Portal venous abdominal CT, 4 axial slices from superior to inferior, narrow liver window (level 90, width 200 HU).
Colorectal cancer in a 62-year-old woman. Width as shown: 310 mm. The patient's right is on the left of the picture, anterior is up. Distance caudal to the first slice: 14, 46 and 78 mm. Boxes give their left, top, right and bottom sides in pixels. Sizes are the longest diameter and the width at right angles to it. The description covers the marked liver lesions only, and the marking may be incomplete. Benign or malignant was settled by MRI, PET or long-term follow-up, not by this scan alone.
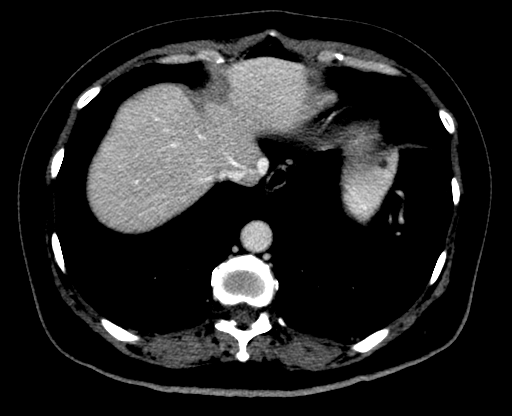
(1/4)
Hypoattenuating focal lesion in the left hepatic lobe, near the dome, about 7 x 5 mm. It is too small to characterize. Its bounding box is left=378, top=159, right=386, bottom=169.
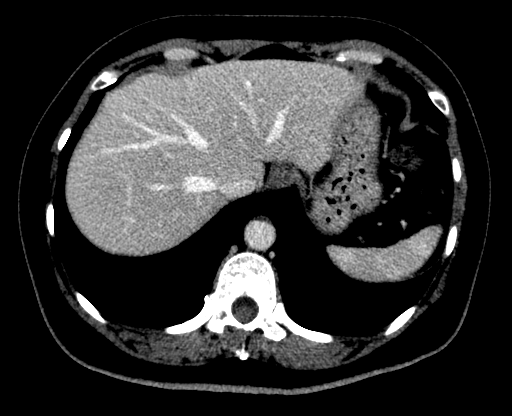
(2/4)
No liver lesion is outlined on this slice. The liver measures about 115 HU.
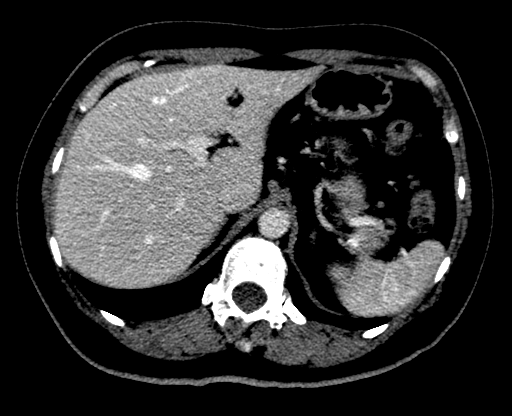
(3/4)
No focal lesion was marked in the liver shown. The liver measures about 110 HU.
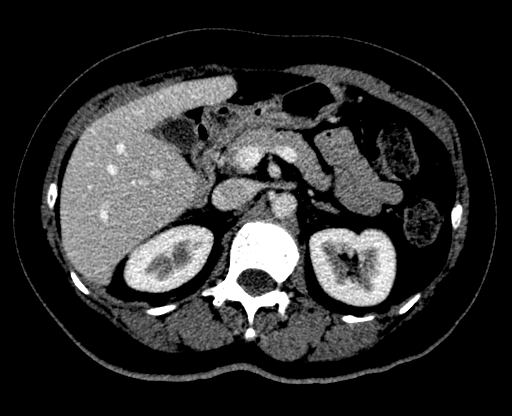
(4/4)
No focal lesion was marked in the liver shown. Liver attenuation is about 110 HU.
Summary: The scan shows one marked liver lesion in the left lobe.
Outcome: MRI, PET or follow-up imaging showed it to be benign.